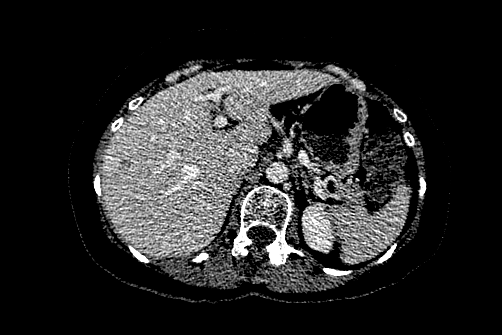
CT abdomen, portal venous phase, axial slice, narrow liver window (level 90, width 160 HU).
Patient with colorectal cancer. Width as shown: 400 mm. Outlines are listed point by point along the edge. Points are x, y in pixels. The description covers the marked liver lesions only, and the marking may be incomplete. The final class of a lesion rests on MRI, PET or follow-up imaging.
FINDINGS: There is a hypoattenuating lesion in the right liver lobe, measuring about 1.0 x 0.8 cm. This slice passes through the superior margin of the lesion. Its edge follows 126,158 132,163 132,166 121,168 121,163.
IMPRESSION: Hypoattenuating lesion in the right liver lobe, 1.0 cm on this slice.
Outcome: MRI, PET or follow-up imaging showed it to be malignant.